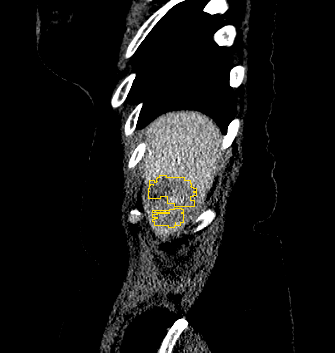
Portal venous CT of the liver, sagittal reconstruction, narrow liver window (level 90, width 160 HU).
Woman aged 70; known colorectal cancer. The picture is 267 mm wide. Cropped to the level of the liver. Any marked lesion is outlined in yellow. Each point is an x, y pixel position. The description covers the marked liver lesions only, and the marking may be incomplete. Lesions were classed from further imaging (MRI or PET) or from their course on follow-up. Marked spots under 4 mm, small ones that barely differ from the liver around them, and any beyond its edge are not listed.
FINDINGS: This plane shows two marked areas that are joined on neighboring planes. (1) Heterogeneous mass, 38 x 26 mm, in the right hepatic lobe, at (178, 191). (2) 25 x 19 mm nearly isoattenuating lesion in the right hepatic lobe, about 85 HU, at (175, 215). Part 1 measures mostly 65 to 100 HU, relative to about 100 HU in the adjacent liver.
Outcome: MRI, PET or follow-up imaging showed the lesion to be malignant.